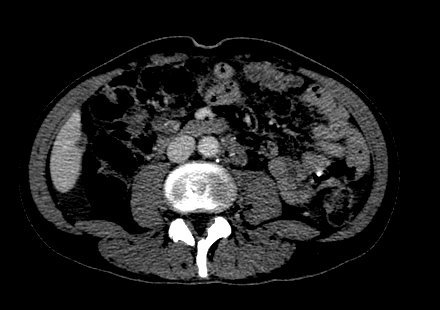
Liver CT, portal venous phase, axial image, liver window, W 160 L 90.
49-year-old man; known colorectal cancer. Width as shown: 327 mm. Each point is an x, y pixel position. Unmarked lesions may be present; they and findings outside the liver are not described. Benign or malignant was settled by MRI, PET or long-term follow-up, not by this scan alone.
There is a hypoattenuating lesion in the right lobe, measuring about 8 by 6 mm. It lies at (79, 142). MRI, PET or follow-up imaging showed it to be malignant.